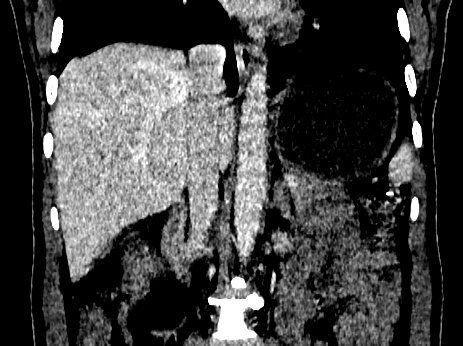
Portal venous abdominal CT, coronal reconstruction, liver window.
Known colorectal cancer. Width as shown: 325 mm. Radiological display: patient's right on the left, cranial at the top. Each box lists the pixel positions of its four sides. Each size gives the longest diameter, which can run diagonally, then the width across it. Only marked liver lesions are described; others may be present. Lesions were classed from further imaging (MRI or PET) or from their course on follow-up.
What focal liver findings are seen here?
No focal lesion was marked in the liver shown.